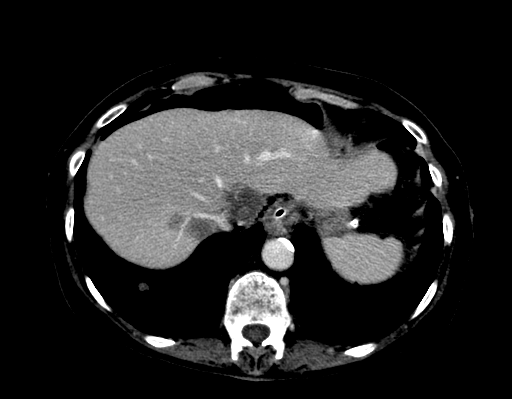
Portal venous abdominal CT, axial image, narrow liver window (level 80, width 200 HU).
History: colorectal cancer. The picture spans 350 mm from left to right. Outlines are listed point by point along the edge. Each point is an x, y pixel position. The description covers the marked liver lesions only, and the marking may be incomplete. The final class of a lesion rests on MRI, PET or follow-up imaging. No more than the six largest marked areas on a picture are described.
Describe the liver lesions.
This slice shows three marked liver lesions. (1) 31 x 26 mm hypoattenuating mass in the liver, subcapsular, outline (245, 187) (255, 189) (259, 193) (264, 194) (267, 198) (267, 203) (258, 212) (254, 222) (249, 225) (243, 225) (232, 221) (224, 211) (225, 198) (230, 193) (236, 193) (238, 190). (2) 16 x 14 mm rounded hypoattenuating lesion in the liver, subcapsular, outline (194, 218) (206, 219) (210, 223) (210, 229) (206, 236) (195, 238) (188, 233) (188, 224) (191, 219). (3) 12 x 10 mm rounded hypoattenuating lesion in the right hepatic lobe, outline (175, 215) (181, 216) (183, 221) (181, 228) (178, 230) (170, 228) (168, 224) (170, 219).
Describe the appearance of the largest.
Lesion 1 has about 55 HU lower attenuation than the background liver (35 versus 90 HU).
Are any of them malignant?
On further imaging or long-term follow-up, all of them proved malignant.